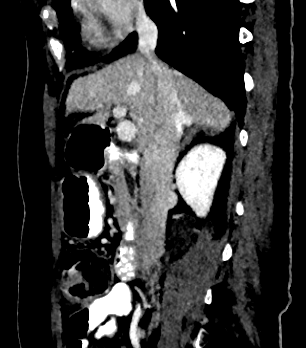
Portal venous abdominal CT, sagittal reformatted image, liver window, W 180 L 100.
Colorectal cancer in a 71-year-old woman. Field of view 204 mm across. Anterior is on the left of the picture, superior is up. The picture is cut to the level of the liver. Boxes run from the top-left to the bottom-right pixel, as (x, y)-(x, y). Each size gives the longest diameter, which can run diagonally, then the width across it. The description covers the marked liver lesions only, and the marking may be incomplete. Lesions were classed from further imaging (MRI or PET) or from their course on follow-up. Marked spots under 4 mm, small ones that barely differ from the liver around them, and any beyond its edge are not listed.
{"findings": "No focal lesion was marked in the liver shown. The liver measures about 120 HU."}